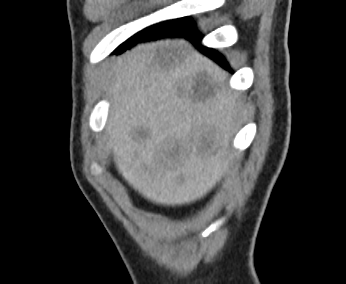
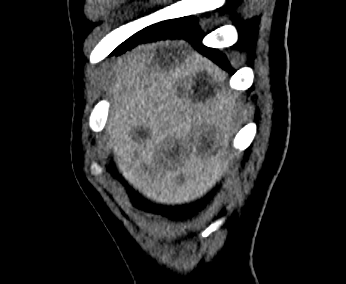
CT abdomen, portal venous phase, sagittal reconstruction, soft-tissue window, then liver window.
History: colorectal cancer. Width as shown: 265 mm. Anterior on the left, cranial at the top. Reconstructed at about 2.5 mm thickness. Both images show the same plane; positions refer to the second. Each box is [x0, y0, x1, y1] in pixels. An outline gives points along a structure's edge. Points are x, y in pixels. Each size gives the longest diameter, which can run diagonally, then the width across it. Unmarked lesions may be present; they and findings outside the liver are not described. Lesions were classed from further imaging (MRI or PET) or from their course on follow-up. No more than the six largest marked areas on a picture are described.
Liver: This plane shows six marked areas that merge with one another outside it. (1) Heterogeneous mass, 57 x 31 mm, in the right hepatic lobe, within [154, 122, 221, 168]. (2) Heterogeneous lesion, 36 x 24 mm, mostly 20 to 60 HU, in the right lobe, within [175, 71, 220, 101]. (3) 34 x 24 mm hypoattenuating mass lesion in the right liver lobe, subcapsular, within [145, 41, 188, 70]. (4) Hypoattenuating lesion, 15 x 12 mm, in the right hepatic lobe, within [131, 125, 149, 140]. (5) 14 x 7 mm hypoattenuating focal lesion in the right liver lobe, outline 143,161 146,161 146,164 151,166 152,168 157,168 153,169 153,175 151,175 148,171 145,171 145,169 143,168. (6) Hypoattenuating lesion, 9 mm, in the right hepatic lobe, within [175, 172, 185, 182]. Area 1's attenuation varies from about 40 to 65 HU, relative to about 85 HU in the background liver.
IMPRESSION: Multiple liver lesions in the right lobe, up to 57 mm here.
Outcome: All of them were malignant.